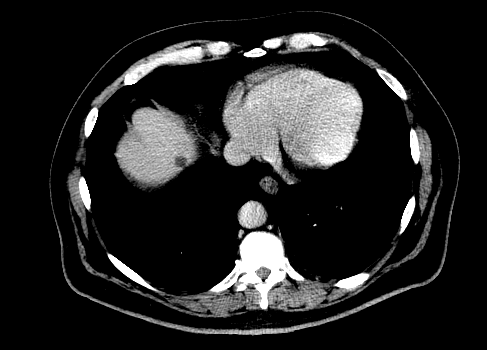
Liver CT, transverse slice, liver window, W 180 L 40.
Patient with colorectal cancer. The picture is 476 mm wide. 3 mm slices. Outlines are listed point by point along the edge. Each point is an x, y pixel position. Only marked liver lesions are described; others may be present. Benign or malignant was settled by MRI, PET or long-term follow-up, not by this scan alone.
- Findings: Hypoattenuating lesion in the right lobe, about 9 mm.
- Appearance: It is too small to characterize.
- Position: Its outline runs through 180,157 184,159 184,162 182,164 177,164 176,159.
- Impression: Hypoattenuating lesion in the right lobe, 9 mm on this slice.
- Outcome: MRI, PET or follow-up imaging showed it to be benign.